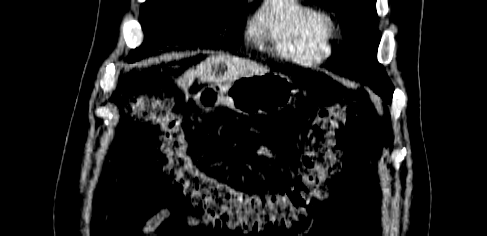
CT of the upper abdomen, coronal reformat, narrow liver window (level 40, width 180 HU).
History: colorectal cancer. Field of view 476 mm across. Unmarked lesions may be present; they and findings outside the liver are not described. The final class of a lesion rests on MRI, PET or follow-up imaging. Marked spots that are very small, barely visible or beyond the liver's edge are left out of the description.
Markedly hypoattenuating lesion in the liver, about 1.8 x 1.4 cm. It has about 55 HU lower attenuation than the adjacent liver (10 versus 65 HU). It is well circumscribed. MRI, PET or follow-up imaging showed it to be benign.